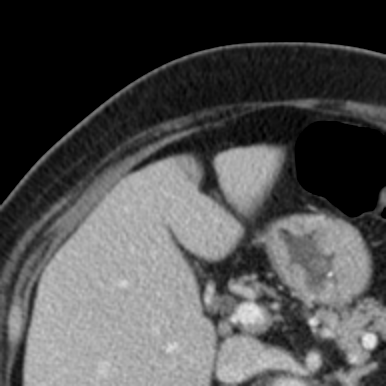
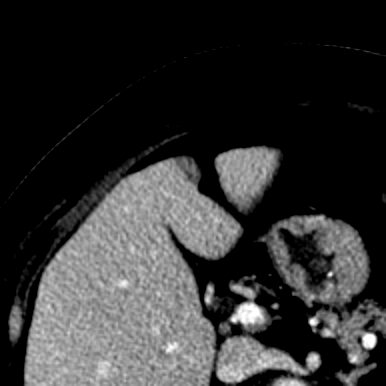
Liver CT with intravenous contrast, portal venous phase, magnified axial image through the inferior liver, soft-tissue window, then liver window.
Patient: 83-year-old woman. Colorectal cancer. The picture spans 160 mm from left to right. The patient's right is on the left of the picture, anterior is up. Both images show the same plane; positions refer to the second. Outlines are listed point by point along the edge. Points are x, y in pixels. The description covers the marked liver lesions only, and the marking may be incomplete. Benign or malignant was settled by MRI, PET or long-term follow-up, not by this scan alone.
FINDINGS: This slice shows a hypoattenuating lesion of about 1.2 x 0.6 cm in the left hepatic lobe, subcapsular. It measures about 80 HU relative to about 120 HU in the background liver. Outline: 180,156 191,160 197,174 195,179 188,179 178,169 176,164.
Summary: Hypoattenuating lesion in the left hepatic lobe, 1.2 cm on this slice.
Final class: It proved benign.